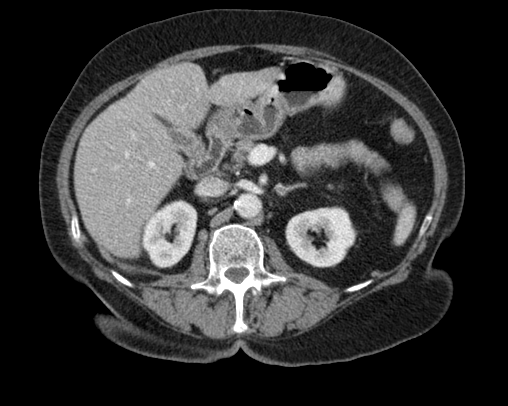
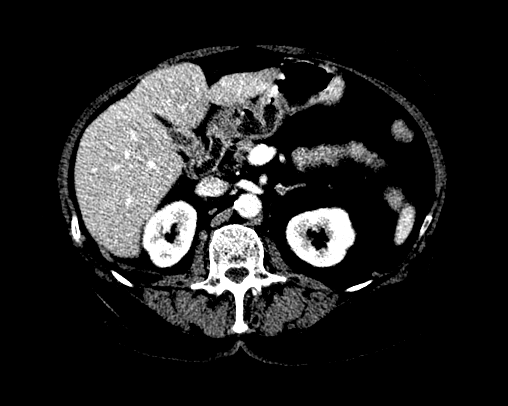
CT of the upper abdomen, portal venous phase, transverse slice, soft-tissue window, then liver window.
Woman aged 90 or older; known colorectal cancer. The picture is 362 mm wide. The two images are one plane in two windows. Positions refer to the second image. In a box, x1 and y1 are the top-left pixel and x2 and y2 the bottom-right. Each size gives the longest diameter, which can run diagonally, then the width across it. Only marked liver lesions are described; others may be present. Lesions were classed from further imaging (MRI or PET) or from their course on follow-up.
Findings: No liver lesion is outlined on this slice. Liver attenuation is about 110 HU.